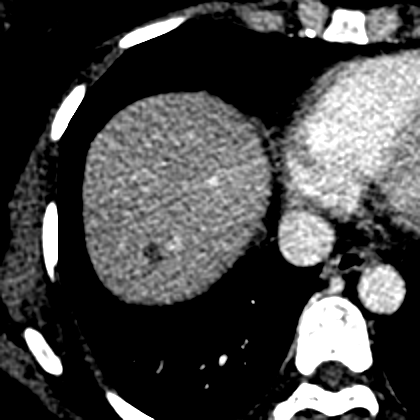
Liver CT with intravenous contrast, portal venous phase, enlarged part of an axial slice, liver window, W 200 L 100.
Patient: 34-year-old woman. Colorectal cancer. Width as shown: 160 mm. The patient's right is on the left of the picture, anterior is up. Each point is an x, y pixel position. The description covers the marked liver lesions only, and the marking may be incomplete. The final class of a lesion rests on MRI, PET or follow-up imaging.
This slice shows a hypoattenuating focal lesion of about 0.9 cm in the right lobe, near the hepatic dome. It lies at (154, 254). It was classed as benign.